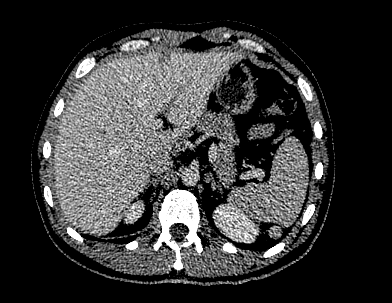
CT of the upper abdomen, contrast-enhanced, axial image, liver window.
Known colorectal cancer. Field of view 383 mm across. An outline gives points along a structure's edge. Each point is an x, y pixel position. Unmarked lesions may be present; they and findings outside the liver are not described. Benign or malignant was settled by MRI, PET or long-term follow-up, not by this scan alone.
Hypoattenuating focal lesion in the left lobe, about 12 x 10 mm. It has about 20 HU lower attenuation than the background liver (70 versus 90 HU). Its outline runs through 163,53 168,54 170,59 165,62 160,62 158,57. It was classed as malignant on MRI, PET or follow-up.